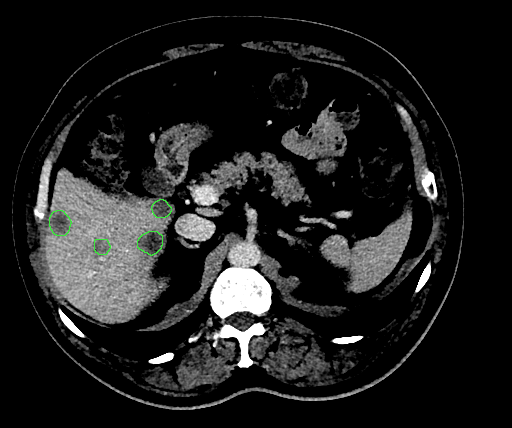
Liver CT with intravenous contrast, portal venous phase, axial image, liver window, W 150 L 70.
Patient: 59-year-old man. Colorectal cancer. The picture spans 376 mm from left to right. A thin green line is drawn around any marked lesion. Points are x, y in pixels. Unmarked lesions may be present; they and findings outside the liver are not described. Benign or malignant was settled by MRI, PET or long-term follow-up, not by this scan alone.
Liver: This slice shows four marked liver lesions. (1) Round hypoattenuating focal lesion, 18 x 16 mm, in the right hepatic lobe, at (151, 242). (2) 18 x 14 mm hypoattenuating focal lesion in the right lobe, about 50 HU, at (59, 222). (3) Round hypoattenuating lesion, 13 x 12 mm, about 40 HU, in the right hepatic lobe, with the slice passing through its inferior margin, at (161, 209). (4) 11 x 11 mm hypoattenuating focal lesion in the right lobe, about 60 HU, at (101, 246). Lesion 1 measures about 30 HU relative to about 80 HU in the background liver.
Impression: Multiple liver lesions in the right lobe, up to 18 mm here. All are hypoattenuating to the liver.
Outcome: All of them proved malignant.